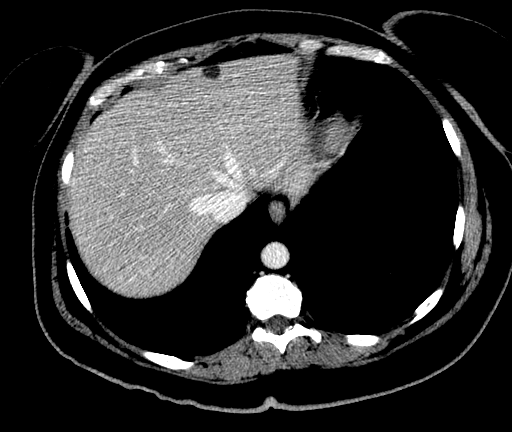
CT abdomen with intravenous contrast, portal venous phase, axial, coronal and sagittal views through a lesion, liver window, W 180 L 60.
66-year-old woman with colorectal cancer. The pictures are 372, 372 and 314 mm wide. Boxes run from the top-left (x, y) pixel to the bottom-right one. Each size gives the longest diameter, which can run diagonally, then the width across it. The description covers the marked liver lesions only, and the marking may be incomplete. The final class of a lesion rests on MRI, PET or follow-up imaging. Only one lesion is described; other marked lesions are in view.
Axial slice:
A markedly hypoattenuating focal lesion is seen in the left liver lobe, subcapsular; it measures about 1.4 x 1.1 cm on this slice. Its attenuation is about -5 HU; the background liver is about 80 HU. It is well defined. Location on the image: (203, 64) to (221, 78).
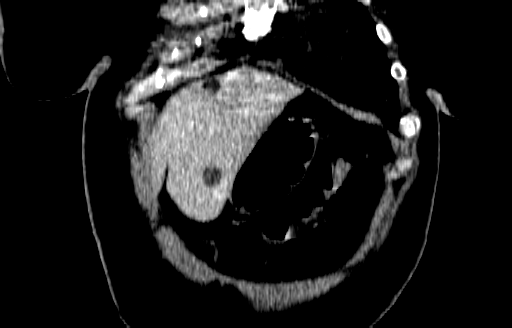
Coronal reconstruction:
1.3 x 1.1 cm. It lies within (203, 80) to (220, 93).
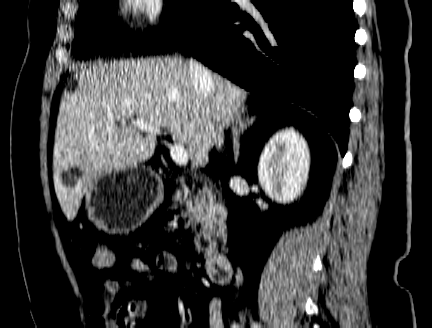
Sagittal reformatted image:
1.1 x 1.0 cm. Position: (64, 80) to (78, 93).
Conclusion: Over all slices, the lesion is 1.6 x 1.2 x 1.0 cm in extent (transverse x anteroposterior x craniocaudal), about 0.88 mL.
Final classification: It proved benign.